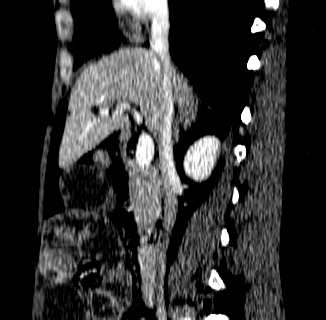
CT of the upper abdomen with intravenous contrast, portal venous phase, sagittal reformatted image, liver window.
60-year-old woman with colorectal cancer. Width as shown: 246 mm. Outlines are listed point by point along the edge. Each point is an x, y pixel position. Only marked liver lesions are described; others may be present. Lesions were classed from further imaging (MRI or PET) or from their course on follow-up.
{"findings": "Two focal liver lesions are marked on this plane. (1) Hypoattenuating lesion, 0.9 cm, in the liver, outline (92, 103) (99, 103) (99, 113) (93, 113) (93, 111) (91, 110). (2) Hypoattenuating focal lesion, 0.5 x 0.3 cm, in the liver, subcapsular, outline (68, 111) (71, 111) (69, 115) (67, 115).", "appearance": "They are under 1 cm, too small to characterize on CT.", "impression": "Two liver lesions, the larger 0.9 cm on this plane.", "outcome": "On further imaging or long-term follow-up, both proved benign."}